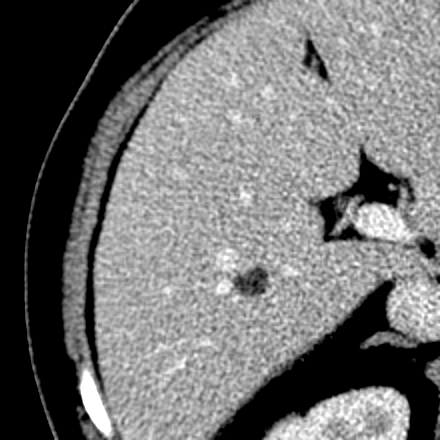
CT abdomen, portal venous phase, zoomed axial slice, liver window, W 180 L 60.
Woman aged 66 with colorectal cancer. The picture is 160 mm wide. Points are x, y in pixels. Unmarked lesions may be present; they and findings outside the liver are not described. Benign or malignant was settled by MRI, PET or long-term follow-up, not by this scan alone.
An ovoid markedly hypoattenuating focal lesion is seen in the right lobe; it measures about 15 x 11 mm on this slice. It measures about 15 HU relative to about 90 HU in the background liver. Its margin is well defined. It lies at (254, 282). It proved to be benign.